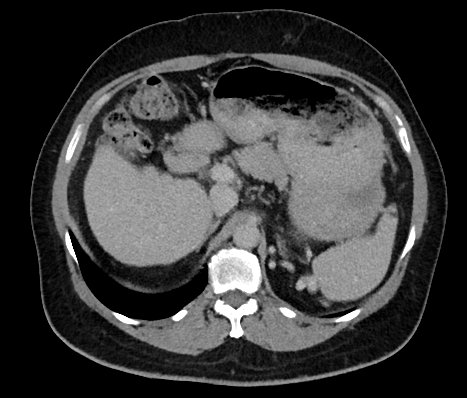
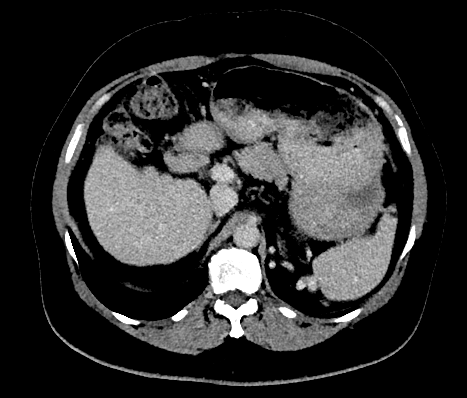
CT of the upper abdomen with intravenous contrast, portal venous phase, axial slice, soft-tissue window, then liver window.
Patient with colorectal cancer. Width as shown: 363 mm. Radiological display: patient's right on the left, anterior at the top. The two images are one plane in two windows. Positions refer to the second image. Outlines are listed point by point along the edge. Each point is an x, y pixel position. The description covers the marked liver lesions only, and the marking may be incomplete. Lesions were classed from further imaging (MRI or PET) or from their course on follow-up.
No liver lesion was outlined on this slice.